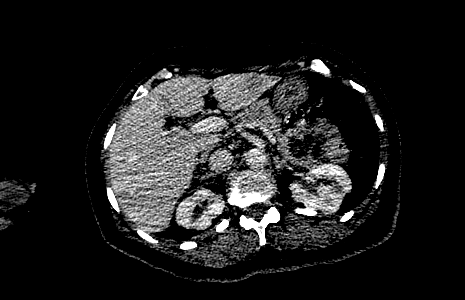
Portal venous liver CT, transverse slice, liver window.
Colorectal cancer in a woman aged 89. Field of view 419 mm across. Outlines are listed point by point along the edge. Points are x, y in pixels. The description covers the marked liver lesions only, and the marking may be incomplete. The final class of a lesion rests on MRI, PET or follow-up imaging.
Liver: There is a rounded mildly hypoattenuating lesion in the left hepatic lobe, measuring about 19 by 16 mm. It measures about 80 HU relative to about 95 HU in the background liver. Outline: 250,73 257,73 261,75 263,77 262,79 263,81 259,88 249,91 246,89 244,85 244,81 246,76.
Conclusion: Rounded mildly hypoattenuating lesion of 19 mm in the left hepatic lobe.
Final class: It proved malignant.